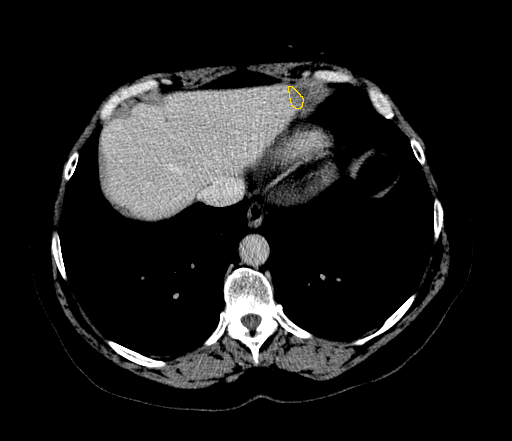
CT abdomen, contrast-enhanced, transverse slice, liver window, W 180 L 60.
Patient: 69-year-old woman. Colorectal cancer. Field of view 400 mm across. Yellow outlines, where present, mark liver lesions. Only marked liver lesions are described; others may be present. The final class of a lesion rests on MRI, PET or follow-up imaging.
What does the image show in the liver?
Hypoattenuating lesion in the left hepatic lobe, about 15 x 6 mm.
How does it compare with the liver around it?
Its attenuation is about 60 HU; the background liver is about 85 HU.
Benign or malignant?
On further imaging or long-term follow-up, it proved malignant.